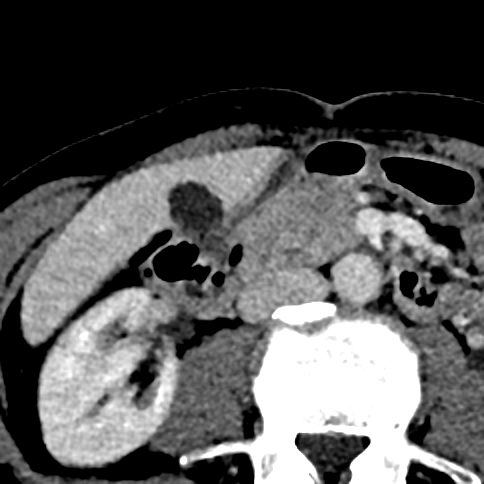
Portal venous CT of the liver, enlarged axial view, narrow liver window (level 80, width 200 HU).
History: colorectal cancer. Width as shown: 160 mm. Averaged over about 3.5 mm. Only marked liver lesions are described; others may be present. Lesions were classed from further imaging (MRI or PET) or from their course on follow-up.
Markedly hypoattenuating lesion in the liver, about 20 x 14 mm. It has about 100 HU lower attenuation than the background liver (10 versus 110 HU). Its margin is well defined. It was classed as benign on MRI, PET or follow-up.